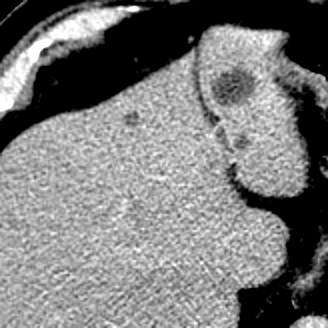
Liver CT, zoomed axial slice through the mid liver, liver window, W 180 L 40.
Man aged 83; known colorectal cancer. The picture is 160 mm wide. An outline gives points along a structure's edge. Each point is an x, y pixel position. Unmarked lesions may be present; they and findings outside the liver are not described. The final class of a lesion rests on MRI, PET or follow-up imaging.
Three marked liver lesions are seen on this slice. (1) Markedly hypoattenuating lesion, 2.3 x 1.6 cm, in the liver, outline 232,68 237,68 240,72 245,70 246,74 255,76 255,85 253,86 255,91 238,99 237,105 230,101 227,105 220,107 212,97 210,88 218,79 218,74 222,72 229,74. (2) Hypoattenuating lesion, 1.0 x 0.8 cm, in the left hepatic lobe, outline 240,132 245,132 245,137 251,140 251,145 246,145 243,151 238,151 232,147 234,143 232,140 237,138. (3) Hypoattenuating lesion, 0.7 cm, in the liver, outline 130,112 137,114 139,118 137,125 128,125 126,116. Lesion 3 is too small to characterize on this CT alone. Lesion 1 measures about 15 HU relative to about 75 HU in the background liver. It is well defined. All of them were classed as benign.